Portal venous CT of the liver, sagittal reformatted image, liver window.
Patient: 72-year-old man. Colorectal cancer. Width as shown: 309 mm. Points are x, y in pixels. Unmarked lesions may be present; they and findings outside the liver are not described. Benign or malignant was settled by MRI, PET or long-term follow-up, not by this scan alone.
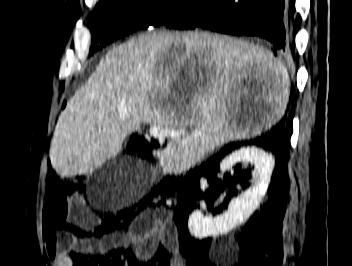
FINDINGS: One marked liver lesion is cut in two separate parts on this plane. (1) Heterogeneous mass, 80 by 65 mm, in the right lobe, at (183, 91). (2) Heterogeneous mass lesion, 73 by 58 mm, mostly 25 to 55 HU, in the right lobe, at (251, 98). Part 1's attenuation varies from about 30 to 55 HU, relative to about 70 HU in the background liver.
Outcome: MRI, PET or follow-up imaging showed the lesion to be malignant.